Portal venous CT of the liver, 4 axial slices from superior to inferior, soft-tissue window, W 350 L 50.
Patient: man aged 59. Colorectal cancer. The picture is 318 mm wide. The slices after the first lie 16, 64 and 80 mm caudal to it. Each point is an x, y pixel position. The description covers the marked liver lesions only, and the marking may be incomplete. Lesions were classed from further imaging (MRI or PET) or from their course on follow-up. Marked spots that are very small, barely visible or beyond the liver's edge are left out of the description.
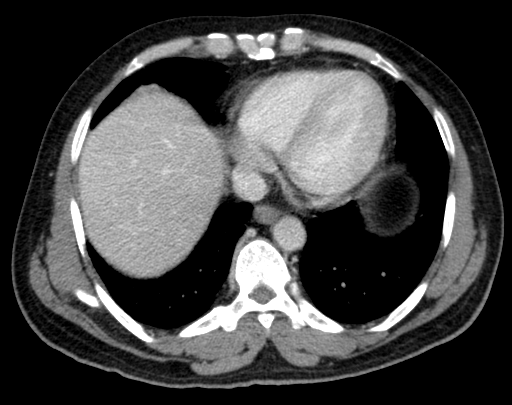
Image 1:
No liver lesion was outlined on this slice. The liver measures about 115 HU.
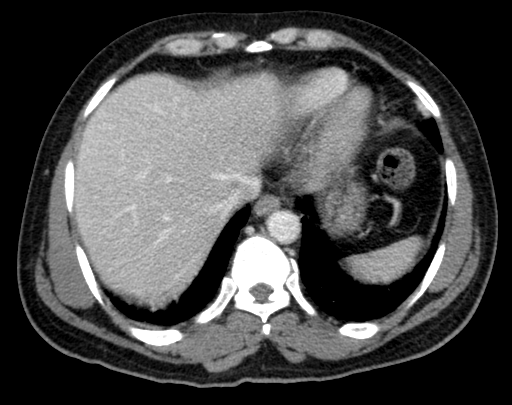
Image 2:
No focal liver lesion is marked on this slice. Liver attenuation is about 115 HU.
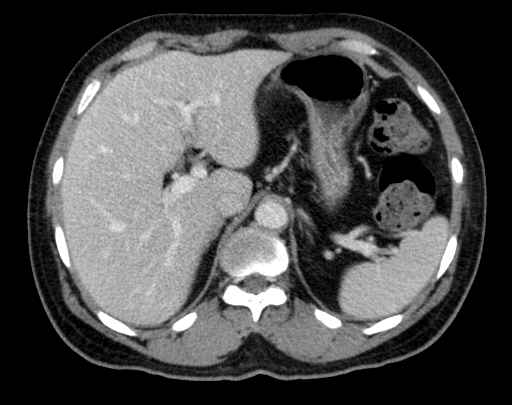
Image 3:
No focal liver lesion is marked on this slice. The liver measures about 115 HU.
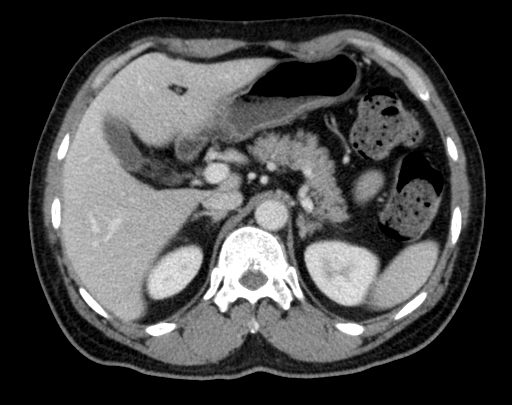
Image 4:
No liver lesion was outlined on this slice. Liver attenuation is about 115 HU.
Summary: No focal liver lesion is marked in this scan.